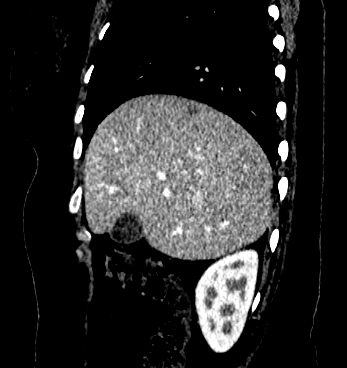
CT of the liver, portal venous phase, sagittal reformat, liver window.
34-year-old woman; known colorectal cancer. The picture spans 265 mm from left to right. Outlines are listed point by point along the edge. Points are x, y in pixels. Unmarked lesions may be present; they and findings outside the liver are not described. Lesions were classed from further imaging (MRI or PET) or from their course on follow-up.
Description: A hypoattenuating focal lesion is seen in the right hepatic lobe, near the hepatic dome; it measures about 9 mm on this plane. Outline: 191,104 197,105 198,107 198,111 193,112 192,114 188,112 188,105.
Summary: Hypoattenuating focal lesion in the right hepatic lobe, up to 9 mm here.
Outcome: Benign lesion.